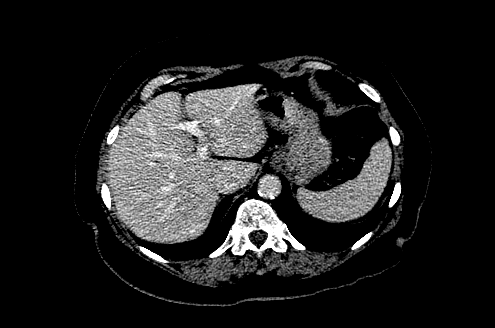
Portal venous CT of the liver, axial slice, narrow liver window (level 80, width 160 HU).
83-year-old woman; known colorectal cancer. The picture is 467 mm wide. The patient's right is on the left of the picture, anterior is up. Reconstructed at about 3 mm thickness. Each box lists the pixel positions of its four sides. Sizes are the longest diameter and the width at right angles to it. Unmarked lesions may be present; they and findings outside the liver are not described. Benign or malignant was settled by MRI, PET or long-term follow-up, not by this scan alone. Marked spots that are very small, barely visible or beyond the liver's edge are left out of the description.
Findings: No liver lesion was outlined on this slice.